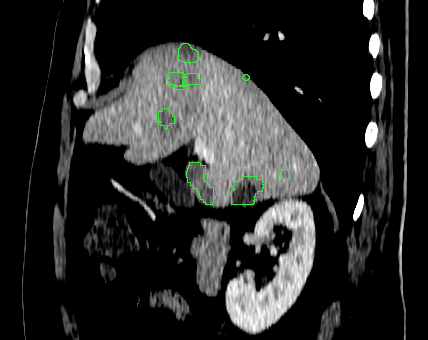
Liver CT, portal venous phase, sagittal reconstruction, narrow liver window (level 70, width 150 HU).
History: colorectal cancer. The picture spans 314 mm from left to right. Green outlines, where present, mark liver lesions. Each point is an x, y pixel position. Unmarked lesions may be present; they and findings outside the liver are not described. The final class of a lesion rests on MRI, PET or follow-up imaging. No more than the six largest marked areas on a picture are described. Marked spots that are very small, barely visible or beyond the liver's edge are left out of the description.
Liver: This plane shows at least five marked liver lesions. (1) Heterogeneous focal lesion, 28 by 21 mm, in the right lobe, subcapsular, at (245, 189). (2) 34 by 16 mm hypoattenuating mass lesion mostly in the right hepatic lobe, subcapsular, about 50 HU, at (195, 174). (3) Mildly hypoattenuating lesion, 24 by 10 mm, about 60 HU, in the liver, at (191, 78). (4) Hypoattenuating focal lesion, 13 by 11 mm, about 55 HU, in the liver, at (165, 117). (5) Hypoattenuating focal lesion, 13 by 9 mm, about 45 HU, in the liver, with the plane passing through its left margin, at (185, 51). Lesion 1 measures mostly 20 to 45 HU, relative to about 85 HU in the background liver.
Summary: Multiple liver lesions, up to 34 mm here.
Final classification: All of them proved malignant.